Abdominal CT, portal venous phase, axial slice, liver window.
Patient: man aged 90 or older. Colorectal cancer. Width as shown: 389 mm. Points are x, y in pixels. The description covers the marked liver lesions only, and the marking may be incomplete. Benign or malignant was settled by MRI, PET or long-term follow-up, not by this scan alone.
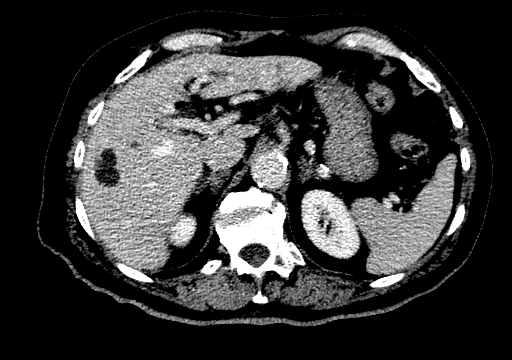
{"findings": "Four focal liver lesions are marked on this slice. (1) Ovoid hypoattenuating lesion, 2.9 x 1.9 cm, in the right lobe, at (104, 164). (2) 0.8 x 0.4 cm hypoattenuating lesion in the right lobe, at (135, 144). (3) 0.8 x 0.3 cm hypoattenuating focal lesion in the left liver lobe, subcapsular, with the slice passing through its inferior margin, at (280, 89). (4) Hypoattenuating lesion, 0.6 x 0.4 cm, in the left liver lobe, at (214, 73). Lesions 2 and 4 are too small to characterize.", "appearance": "Lesion 1's attenuation is about 10 HU; the background liver is about 95 HU. It is well circumscribed.", "impression": "Four liver lesions in both lobes, the largest 2.9 cm on this slice. All are hypoattenuating to the liver.", "outcome": "All of them proved benign."}